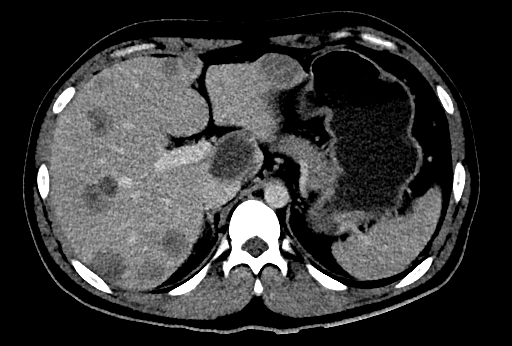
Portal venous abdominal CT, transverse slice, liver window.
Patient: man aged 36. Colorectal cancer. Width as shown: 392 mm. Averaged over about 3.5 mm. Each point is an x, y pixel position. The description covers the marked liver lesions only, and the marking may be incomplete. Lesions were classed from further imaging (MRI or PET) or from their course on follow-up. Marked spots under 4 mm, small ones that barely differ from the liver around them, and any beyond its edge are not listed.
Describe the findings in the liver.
At least seven marked areas are seen in the liver on this slice.
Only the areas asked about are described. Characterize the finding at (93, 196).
Heterogeneous lesion in the right hepatic lobe, about 32 x 22 mm. Its attenuation varies from about 40 to 60 HU, relative to about 85 HU in the background liver. It proved to be malignant.
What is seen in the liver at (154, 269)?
Oval hypoattenuating focal lesion in the right hepatic lobe, posteriorly, about 21 x 14 mm. It measures about 65 HU relative to about 85 HU in the background liver. It proved malignant.
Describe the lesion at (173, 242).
Hypoattenuating focal lesion in the right liver lobe, posteriorly, about 21 x 18 mm. It measures about 60 HU relative to about 85 HU in the background liver. It proved malignant.